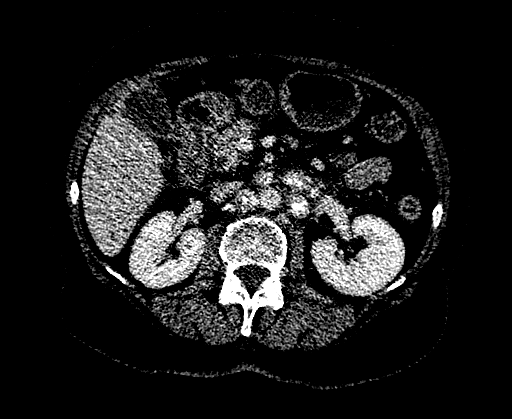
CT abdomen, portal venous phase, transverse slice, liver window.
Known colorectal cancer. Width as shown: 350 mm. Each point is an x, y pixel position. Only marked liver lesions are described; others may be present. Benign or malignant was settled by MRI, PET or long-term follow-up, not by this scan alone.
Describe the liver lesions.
Hypoattenuating focal lesion in the right liver lobe, in its inferior part, anteriorly, about 8 x 6 mm.
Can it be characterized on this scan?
It is under 1 cm, too small to characterize on CT.
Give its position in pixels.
Position: (111, 113).
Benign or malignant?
MRI, PET or follow-up imaging showed it to be benign.